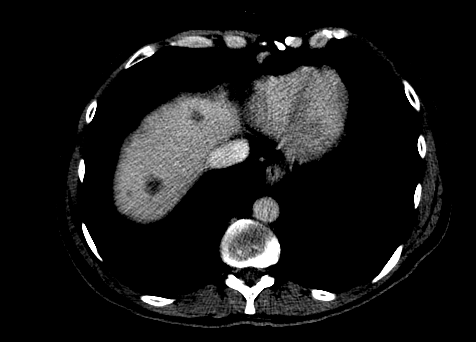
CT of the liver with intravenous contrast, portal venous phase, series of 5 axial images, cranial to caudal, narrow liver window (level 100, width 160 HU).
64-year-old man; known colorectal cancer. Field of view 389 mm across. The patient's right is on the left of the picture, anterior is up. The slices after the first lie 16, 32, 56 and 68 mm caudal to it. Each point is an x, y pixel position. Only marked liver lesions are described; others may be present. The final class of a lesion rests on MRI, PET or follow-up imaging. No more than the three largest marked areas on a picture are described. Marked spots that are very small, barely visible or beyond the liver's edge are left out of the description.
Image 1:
At least two marked liver lesions are seen on this slice. (1) 2.0 x 1.6 cm heterogeneous focal lesion in the right hepatic lobe, at (153, 186). (2) 0.9 cm hypoattenuating focal lesion in the liver, at (197, 117). Lesion 2 is too small to characterize on this CT alone. Most of lesion 1 measures between 40 and 70 HU, relative to about 105 HU in the background liver.
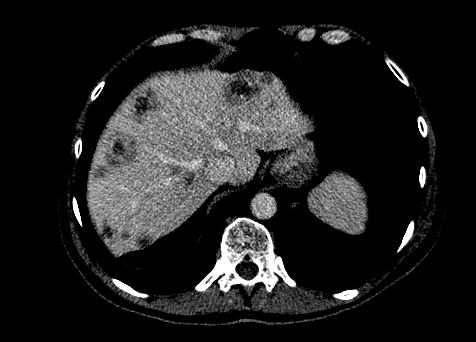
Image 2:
At least ten marked liver lesions are seen on this slice. (1) Oval heterogeneous mass, 4.5 x 2.8 cm, in the left hepatic lobe, subcapsular, at (241, 88). (2) Round heterogeneous lesion, 2.8 x 2.8 cm, mostly 50 to 90 HU, in the right lobe, at (120, 148). (3) Heterogeneous lesion, 2.8 x 2.0 cm, mostly 40 to 70 HU, in the liver, at (144, 105). Most of lesion 1 measures between 35 and 80 HU, relative to about 100 HU in the background liver.
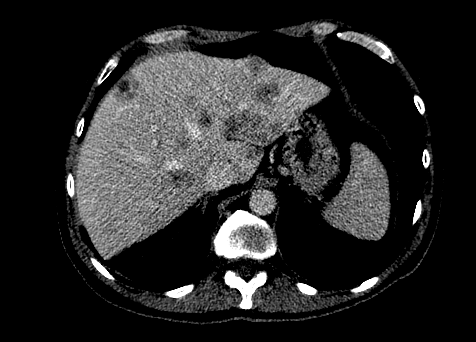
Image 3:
This slice shows at least seven marked areas in the liver. Some of them are parts of one outlined lesion. (1) Lobulated or irregular hypoattenuating lesion, 4.2 x 3.0 cm, mainly in the left lobe, at (244, 125). (2) 2.0 x 1.8 cm hypoattenuating lesion in the left hepatic lobe, about 75 HU, at (265, 92). (3) 1.8 x 1.7 cm rounded heterogeneous focal lesion in the right liver lobe, subcapsular, mostly 40 to 90 HU, at (126, 90). Area 1 has about 25 HU lower attenuation than the background liver (75 versus 100 HU).
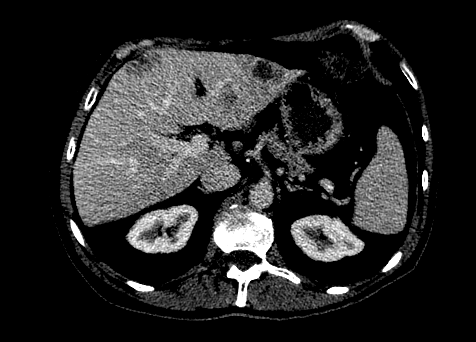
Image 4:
This slice shows three marked liver lesions. (1) Heterogeneous mass lesion, 3.5 x 2.6 cm, in the left lobe, subcapsular, at (267, 73). (2) 2.9 x 1.5 cm heterogeneous lesion in the liver, mostly 50 to 85 HU, at (141, 64). (3) Hypoattenuating lesion, 1.2 x 0.9 cm, about 70 HU, in the left liver lobe, with the slice passing through its superior margin, at (230, 99). Most of lesion 1 measures between 30 and 70 HU, relative to about 90 HU in the adjacent liver.
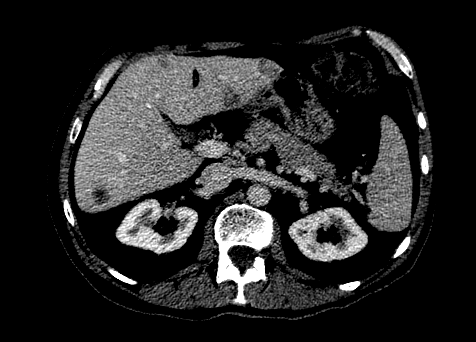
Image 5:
This slice shows four marked liver lesions. (1) Round heterogeneous lesion, 1.7 x 1.4 cm, in the left liver lobe, at (232, 100). (2) 1.6 x 1.2 cm ovoid mildly hypoattenuating lesion in the left liver lobe, about 80 HU, with the slice passing through its inferior margin, at (270, 70). (3) 1.4 x 1.3 cm hypoattenuating focal lesion in the right hepatic lobe, about 50 HU, at (101, 197). Most of lesion 1 measures between 55 and 80 HU, relative to about 100 HU in the background liver.
IMPRESSION: More than 15 liver lesions are marked in the scan in both lobes. Across all its slices, the largest extends 5.5 cm transverse, 4.4 cm anteroposterior and 7.2 cm craniocaudal, with a volume of about 31 mL.
Outcome: On further imaging or long-term follow-up, all of them proved benign.